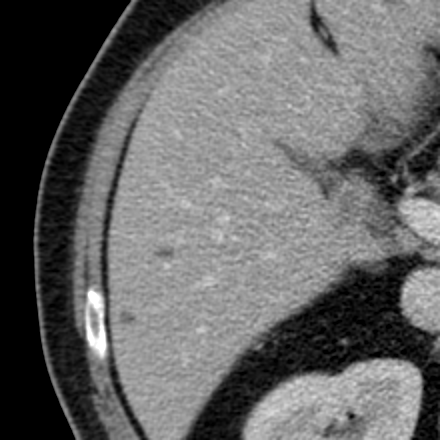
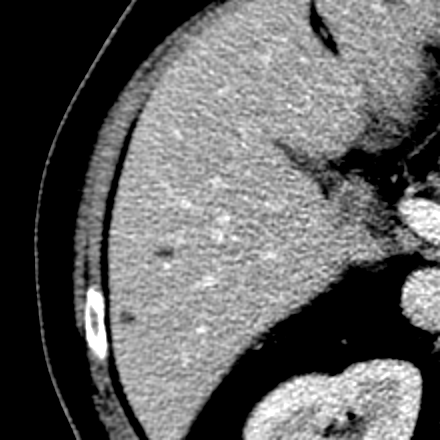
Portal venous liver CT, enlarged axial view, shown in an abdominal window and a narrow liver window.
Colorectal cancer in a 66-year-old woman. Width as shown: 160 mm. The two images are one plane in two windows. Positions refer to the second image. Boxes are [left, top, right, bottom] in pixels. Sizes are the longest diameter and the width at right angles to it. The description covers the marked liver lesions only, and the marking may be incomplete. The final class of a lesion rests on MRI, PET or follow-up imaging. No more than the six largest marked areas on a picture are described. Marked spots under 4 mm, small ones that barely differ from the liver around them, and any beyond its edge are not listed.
- Findings: At least two marked liver lesions are seen on this slice. (1) 9 by 6 mm hypoattenuating lesion in the right lobe, within [150, 244, 175, 259]. (2) 7 by 5 mm hypoattenuating lesion in the right lobe, within [118, 312, 137, 325].
- Appearance: They are too small to characterize.
- Impression: Multiple liver lesions in the right lobe, up to 9 mm here.
- Outcome: MRI, PET or follow-up imaging showed both to be benign.